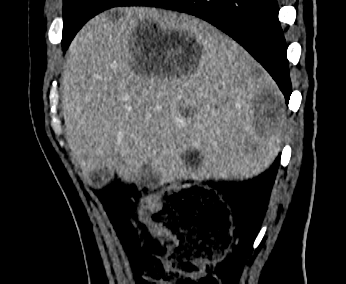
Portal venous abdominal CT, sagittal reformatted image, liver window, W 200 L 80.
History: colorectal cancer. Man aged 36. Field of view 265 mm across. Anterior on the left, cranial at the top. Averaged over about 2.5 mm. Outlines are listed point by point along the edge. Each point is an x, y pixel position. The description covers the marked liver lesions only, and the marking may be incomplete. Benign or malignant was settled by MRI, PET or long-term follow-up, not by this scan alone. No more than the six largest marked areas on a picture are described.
Nine marked areas are seen in the liver on this plane. Some of them join outside this plane. (1) 5.9 x 4.5 cm hypoattenuating lesion in the right liver lobe, outline 145,17 159,20 164,27 188,28 194,34 196,40 203,44 203,51 194,71 179,74 178,77 177,74 170,74 169,77 166,74 165,77 160,77 159,74 141,74 134,70 130,63 129,34 139,20. (2) Oval hypoattenuating lesion, 4.0 x 2.6 cm, about 55 HU, in the right liver lobe, posteriorly, subcapsular, outline 264,86 275,86 279,91 283,104 281,110 282,112 280,114 278,124 274,132 268,135 259,135 257,134 252,124 252,99 258,93 259,89 263,88. (3) Hypoattenuating focal lesion, 2.7 x 1.7 cm, about 50 HU, in the right lobe, outline 143,165 150,166 154,172 157,172 159,174 160,181 158,184 153,184 152,187 148,187 147,184 140,184 139,182 132,181 131,179 129,179 127,174 129,174 130,172 137,172 138,169. (4) 1.9 x 1.5 cm ovoid hypoattenuating lesion in the right lobe, anteriorly, subcapsular, about 45 HU, outline 96,166 107,166 109,169 111,169 110,179 108,179 103,184 93,184 89,179 89,169 95,168. (5) Round mildly hypoattenuating lesion, 1.5 x 1.4 cm, about 70 HU, in the right hepatic lobe, posteriorly, outline 253,138 255,138 256,141 259,141 262,144 258,157 249,156 249,154 246,153 243,149 246,141 252,141. (6) Rounded hypoattenuating lesion, 1.5 x 1.3 cm, about 30 HU, in the right lobe, outline 187,150 199,150 201,154 201,160 200,164 197,167 192,167 191,165 187,164 187,161 184,157 184,154. Area 1's attenuation is about 40 HU; the background liver is about 80 HU. All of them were classed as malignant.